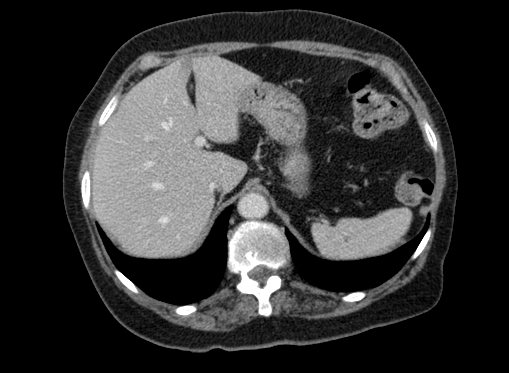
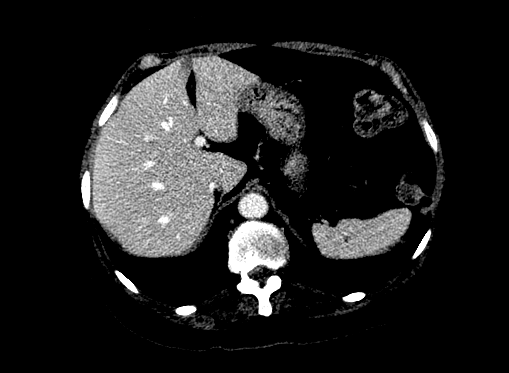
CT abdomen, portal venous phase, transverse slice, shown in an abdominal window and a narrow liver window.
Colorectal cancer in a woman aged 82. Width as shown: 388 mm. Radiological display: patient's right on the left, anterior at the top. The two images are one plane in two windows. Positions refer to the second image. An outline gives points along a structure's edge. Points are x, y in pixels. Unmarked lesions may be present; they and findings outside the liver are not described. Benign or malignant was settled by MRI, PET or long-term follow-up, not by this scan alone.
Findings: A rounded hypoattenuating focal lesion is seen in the liver; it measures about 10 by 9 mm on this slice. It measures about 65 HU relative to about 110 HU in the background liver. Outline: 185,58 191,59 192,66 190,69 180,65 180,61.
IMPRESSION: Rounded hypoattenuating focal lesion in the liver, 10 mm on this slice.
Final classification: Benign.